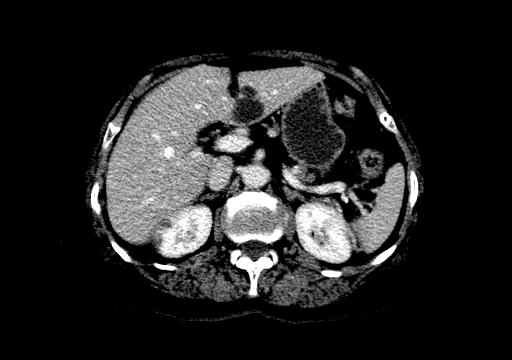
Portal venous abdominal CT, transverse slice, liver window, W 180 L 80.
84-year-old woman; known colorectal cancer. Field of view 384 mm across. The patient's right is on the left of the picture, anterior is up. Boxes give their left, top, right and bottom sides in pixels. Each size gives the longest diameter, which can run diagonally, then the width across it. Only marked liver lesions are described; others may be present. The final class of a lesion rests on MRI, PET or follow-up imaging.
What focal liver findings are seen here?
There is a markedly hypoattenuating lesion in the left liver lobe, measuring about 2.9 x 2.3 cm.
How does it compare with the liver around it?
It has about 90 HU lower attenuation than the background liver (10 versus 100 HU).
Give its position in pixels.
Position: left=232, top=86, right=263, bottom=122.
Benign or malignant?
Benign.